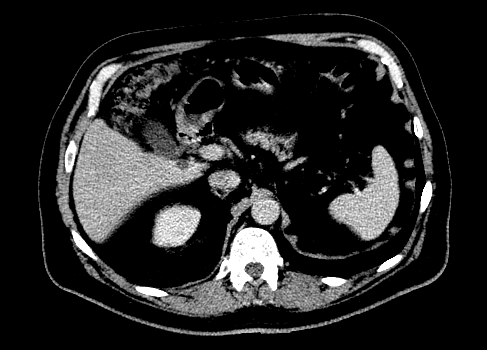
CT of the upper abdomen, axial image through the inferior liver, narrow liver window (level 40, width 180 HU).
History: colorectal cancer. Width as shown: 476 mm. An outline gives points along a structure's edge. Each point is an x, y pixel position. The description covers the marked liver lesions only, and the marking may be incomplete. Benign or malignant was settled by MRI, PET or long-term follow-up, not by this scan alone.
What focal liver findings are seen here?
Ovoid hypoattenuating focal lesion in the right hepatic lobe, inferiorly, subcapsular, about 13 x 10 mm.
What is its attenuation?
It has about 55 HU lower attenuation than the background liver (20 versus 75 HU).
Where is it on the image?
Its outline runs through 179,160 183,160 187,162 186,163 187,164 183,169 178,168 174,163.
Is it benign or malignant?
Benign.